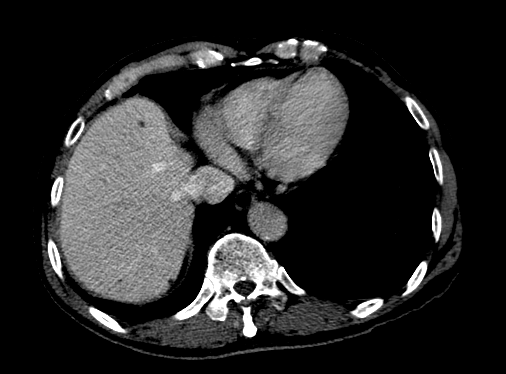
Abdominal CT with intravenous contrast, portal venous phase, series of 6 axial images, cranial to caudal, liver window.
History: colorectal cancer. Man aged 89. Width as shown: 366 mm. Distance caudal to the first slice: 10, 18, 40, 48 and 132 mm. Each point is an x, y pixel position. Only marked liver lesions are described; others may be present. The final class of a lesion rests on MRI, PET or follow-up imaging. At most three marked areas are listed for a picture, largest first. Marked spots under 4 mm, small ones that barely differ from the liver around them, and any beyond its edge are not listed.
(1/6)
This slice shows at least two marked liver lesions. (1) 6 mm hypoattenuating lesion in the liver, at (142, 124). (2) 4 mm hypoattenuating lesion in the right hepatic lobe, posteriorly, at (170, 281). They are under 1 cm, too small to characterize on CT.
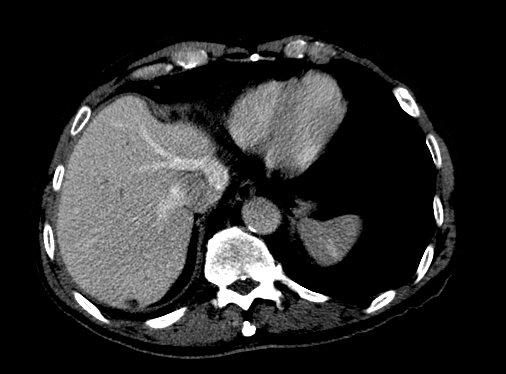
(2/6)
An oval hypoattenuating lesion is seen in the right lobe, posteriorly, subcapsular; it measures about 11 x 9 mm on this slice. It measures about 35 HU relative to about 110 HU in the background liver. It is well defined. Location on the image: (132, 304).
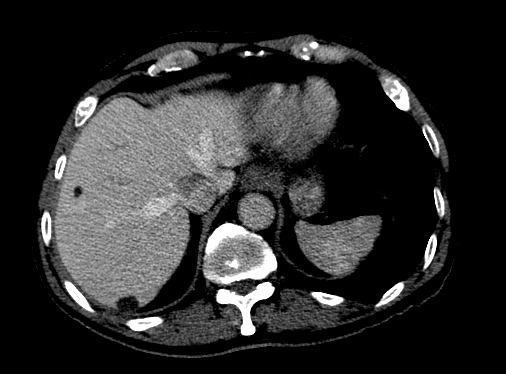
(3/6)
Two focal liver lesions are marked on this slice. (1) Ovoid markedly hypoattenuating lesion, 18 x 12 mm, in the right liver lobe, posteriorly, at (126, 305). (2) Hypoattenuating lesion, 9 mm, in the right hepatic lobe, at (77, 191). Lesion 2 is too small to characterize on this CT alone. Lesion 1's attenuation is about 10 HU; the background liver is about 105 HU. It is well circumscribed.
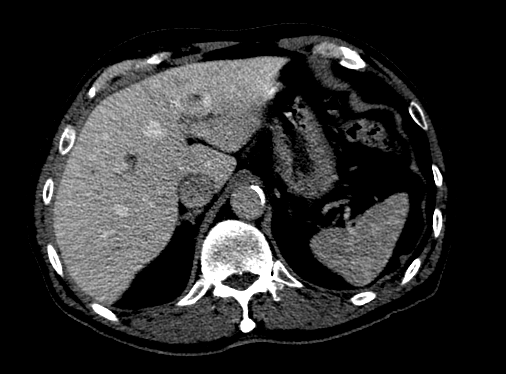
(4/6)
Two marked liver lesions are seen on this slice. (1) Hypoattenuating lesion, 9 x 7 mm, in the left liver lobe, at (197, 98). (2) 5 mm hypoattenuating focal lesion in the left liver lobe, at (210, 116). Lesion 2 is too small to characterize on this CT alone.
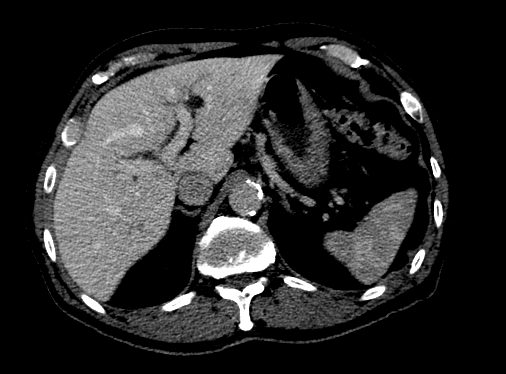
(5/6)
There is a rounded markedly hypoattenuating focal lesion in the left lobe, measuring about 13 x 12 mm. It measures about 15 HU relative to about 110 HU in the background liver. It is well circumscribed. Location on the image: (194, 102).
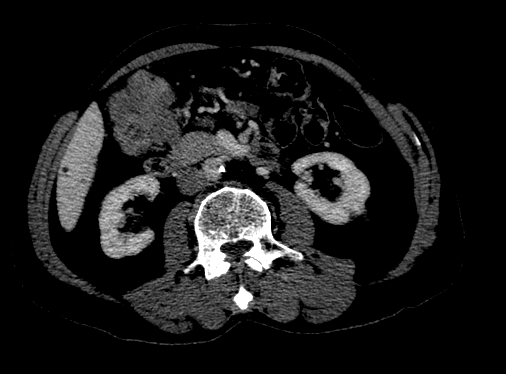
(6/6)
A hypoattenuating lesion is seen in the right hepatic lobe, inferiorly; it measures about 7 mm on this slice. It is too small to characterize on this CT alone. It lies at (65, 170).
IMPRESSION: These slices show seven marked liver lesions in both lobes. Over all its slices, the largest spans 18 mm transverse, 15 mm anteroposterior and 24 mm craniocaudal, volume about 2.8 mL.
Outcome: All of them were benign.